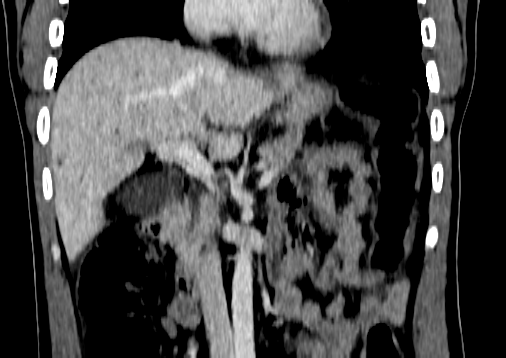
CT of the upper abdomen, portal venous phase, coronal reformatted image, liver window, W 180 L 80.
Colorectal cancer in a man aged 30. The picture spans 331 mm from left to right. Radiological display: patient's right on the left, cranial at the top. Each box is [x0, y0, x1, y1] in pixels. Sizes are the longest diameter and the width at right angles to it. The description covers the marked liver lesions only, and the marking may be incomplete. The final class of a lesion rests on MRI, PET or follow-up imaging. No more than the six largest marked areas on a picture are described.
Description: Two focal liver lesions are marked on this plane. (1) 14 by 13 mm round hypoattenuating lesion in the liver, within [261, 70, 280, 88]. (2) Hypoattenuating lesion, 6 mm, in the right liver lobe, within [56, 156, 63, 164]. Lesion 2 is too small to characterize. Lesion 1 measures about 60 HU relative to about 95 HU in the adjacent liver.
Summary: Two liver lesions, the larger 14 mm on this plane.
Outcome: Both were classed as benign on MRI, PET or follow-up.